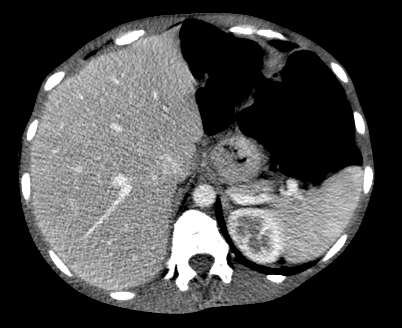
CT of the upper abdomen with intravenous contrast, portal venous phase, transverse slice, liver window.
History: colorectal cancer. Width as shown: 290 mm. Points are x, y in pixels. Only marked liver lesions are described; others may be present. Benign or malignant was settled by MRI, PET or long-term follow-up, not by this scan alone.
FINDINGS: No liver lesion was outlined on this slice.